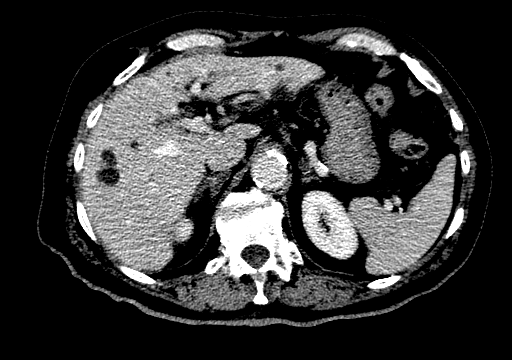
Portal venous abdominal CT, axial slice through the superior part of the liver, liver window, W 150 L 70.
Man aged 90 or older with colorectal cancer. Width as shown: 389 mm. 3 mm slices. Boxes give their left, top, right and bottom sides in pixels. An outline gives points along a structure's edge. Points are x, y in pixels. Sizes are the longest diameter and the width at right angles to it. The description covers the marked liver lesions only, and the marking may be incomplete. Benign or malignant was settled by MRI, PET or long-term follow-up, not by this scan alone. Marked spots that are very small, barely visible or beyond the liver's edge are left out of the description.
FINDINGS: This slice shows at least six marked liver lesions. (1) Oval hypoattenuating lesion, 2.9 x 1.8 cm, in the right lobe, within left=96, top=149, right=119, bottom=186. (2) 1.4 x 0.7 cm hypoattenuating lesion in the left hepatic lobe, with the slice passing through its inferior margin, outline (279, 87) (285, 87) (291, 93) (288, 96) (284, 97) (286, 95) (283, 92) (280, 93) (273, 91). (3) 0.6 cm hypoattenuating lesion in the left lobe, within left=276, top=64, right=283, bottom=70. (4) Hypoattenuating lesion, 0.5 cm, in the right lobe, within left=132, top=143, right=137, bottom=148. (5) Hypoattenuating lesion, 0.6 x 0.4 cm, in the left lobe, within left=210, top=71, right=216, bottom=75. (6) 0.5 cm hypoattenuating lesion in the liver, within left=165, top=71, right=171, bottom=76. Lesions 3, 4, 5 and 6 are too small to characterize. Lesion 1 measures about 20 HU relative to about 95 HU in the background liver. It is well circumscribed.
Impression: Multiple liver lesions in both lobes, up to 2.9 cm here. All are hypoattenuating to the liver.
Outcome: All of them were benign.